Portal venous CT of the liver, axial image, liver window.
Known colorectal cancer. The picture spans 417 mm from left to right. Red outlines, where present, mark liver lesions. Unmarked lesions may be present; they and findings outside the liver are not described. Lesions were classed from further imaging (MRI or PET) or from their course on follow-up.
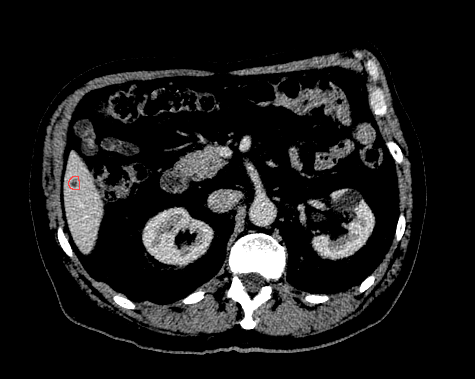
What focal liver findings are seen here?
Hypoattenuating focal lesion in the right liver lobe, about 9 by 7 mm.
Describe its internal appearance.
It is too small to characterize.
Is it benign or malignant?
On further imaging or long-term follow-up, it proved benign.